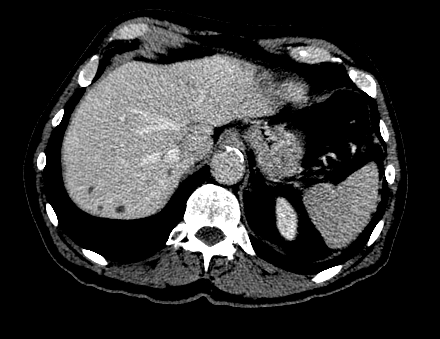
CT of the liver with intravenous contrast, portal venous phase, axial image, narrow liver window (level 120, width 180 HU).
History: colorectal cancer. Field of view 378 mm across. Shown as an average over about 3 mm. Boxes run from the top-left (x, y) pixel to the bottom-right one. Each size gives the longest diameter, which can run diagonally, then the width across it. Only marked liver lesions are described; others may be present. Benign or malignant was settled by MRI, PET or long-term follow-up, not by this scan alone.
- Findings: Three marked liver lesions are seen on this slice. (1) 0.8 cm hypoattenuating focal lesion in the right liver lobe, within (117, 206) to (125, 214). (2) 0.7 x 0.5 cm hypoattenuating focal lesion in the right liver lobe, within (88, 186) to (94, 193). (3) 0.5 cm hypoattenuating lesion in the right liver lobe, within (98, 207) to (102, 210). Lesions 2 and 3 are too small to characterize.
- Impression: Three liver lesions in the right lobe, the largest 0.8 cm on this slice. All are hypoattenuating to the liver.
- Outcome: All of them proved benign.